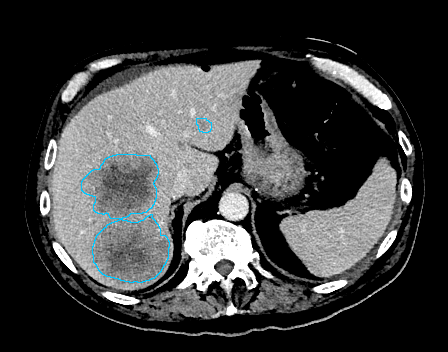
CT of the liver with intravenous contrast, portal venous phase, transverse slice, narrow liver window (level 50, width 150 HU).
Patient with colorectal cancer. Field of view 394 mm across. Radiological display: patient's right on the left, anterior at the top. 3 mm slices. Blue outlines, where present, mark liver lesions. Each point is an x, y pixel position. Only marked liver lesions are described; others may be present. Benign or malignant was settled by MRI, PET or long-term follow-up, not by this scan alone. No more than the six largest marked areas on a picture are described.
Liver: This slice shows three marked areas in the liver. Areas 1 and 2 are parts of one outlined lesion. (1) 68 by 57 mm rounded heterogeneous mass lesion in the right liver lobe, at (129, 251). (2) Heterogeneous mass lesion, 69 by 55 mm, mostly 25 to 60 HU, in the right hepatic lobe, at (124, 184). (3) Mildly hypoattenuating lesion, 12 by 8 mm, about 60 HU, in the left liver lobe, at (205, 126). Area 1's attenuation varies from about 35 to 60 HU, relative to about 70 HU in the background liver.
Conclusion: Multiple liver lesions, up to 69 mm here.
Final classification: All of them proved malignant.